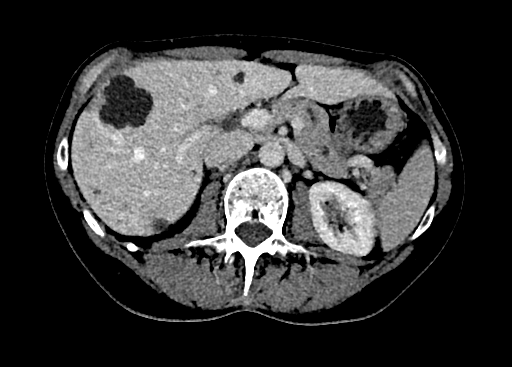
Portal venous CT of the liver, axial, coronal and sagittal views through a lesion, narrow liver window (level 80, width 200 HU).
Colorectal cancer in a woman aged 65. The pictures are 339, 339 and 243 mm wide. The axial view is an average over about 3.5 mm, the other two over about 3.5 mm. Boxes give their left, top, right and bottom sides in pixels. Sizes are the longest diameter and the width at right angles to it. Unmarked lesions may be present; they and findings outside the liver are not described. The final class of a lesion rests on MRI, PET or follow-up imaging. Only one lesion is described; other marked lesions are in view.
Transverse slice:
There is a rounded markedly hypoattenuating lesion in the right liver lobe, measuring about 3.6 x 3.6 cm. It has about 100 HU lower attenuation than the background liver (10 versus 110 HU). It is well defined. Position: left=102, top=74, right=153, bottom=125.
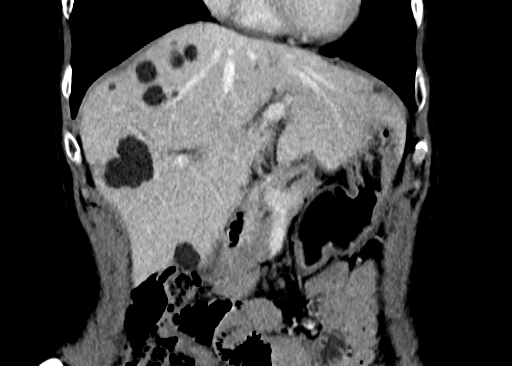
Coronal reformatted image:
3.8 x 3.2 cm. It lies within left=104, top=136, right=153, bottom=186.
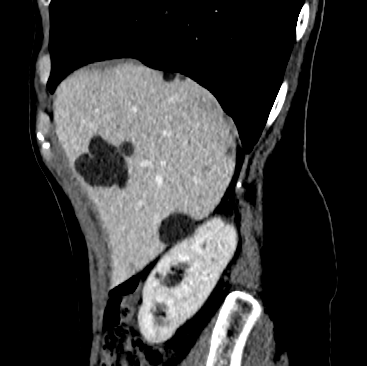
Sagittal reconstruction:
4.2 x 4.0 cm. Position: left=74, top=136, right=134, bottom=186.
IMPRESSION: Across all its slices, the lesion extends 3.8 cm transverse, 4.9 cm anteroposterior and 3.6 cm craniocaudal, with a volume of about 19 mL.
Final class: Benign lesion.